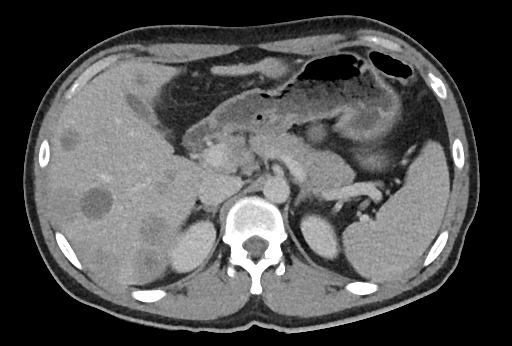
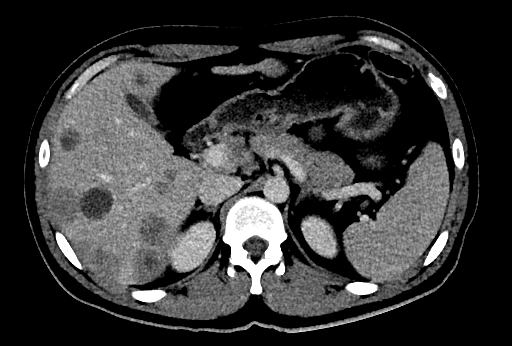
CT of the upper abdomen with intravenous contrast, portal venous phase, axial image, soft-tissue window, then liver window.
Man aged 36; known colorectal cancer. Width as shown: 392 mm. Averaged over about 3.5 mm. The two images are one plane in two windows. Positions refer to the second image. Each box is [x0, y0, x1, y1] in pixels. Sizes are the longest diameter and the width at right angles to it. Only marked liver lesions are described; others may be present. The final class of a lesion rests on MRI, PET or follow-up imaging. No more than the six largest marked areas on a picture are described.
Nine marked areas are seen in the liver on this slice. Some of them join outside this slice. (1) 48 x 27 mm heterogeneous mass in the right liver lobe, within [51, 188, 112, 221]. (2) Oval mildly hypoattenuating lesion, 29 x 19 mm, in the right lobe, posteriorly, within [87, 245, 119, 275]. (3) 23 x 20 mm round hypoattenuating focal lesion in the right liver lobe, posteriorly, within [140, 214, 168, 245]. (4) Round hypoattenuating lesion, 23 x 20 mm, in the right hepatic lobe, posteriorly, within [135, 251, 161, 279]. (5) Hypoattenuating lesion, 17 x 14 mm, in the right hepatic lobe, within [60, 129, 79, 150]. (6) Rounded mildly hypoattenuating lesion, 14 x 12 mm, in the right hepatic lobe, within [95, 125, 110, 141]. Area 1 measures mostly 20 to 65 HU, relative to about 85 HU in the background liver. All of them proved malignant.